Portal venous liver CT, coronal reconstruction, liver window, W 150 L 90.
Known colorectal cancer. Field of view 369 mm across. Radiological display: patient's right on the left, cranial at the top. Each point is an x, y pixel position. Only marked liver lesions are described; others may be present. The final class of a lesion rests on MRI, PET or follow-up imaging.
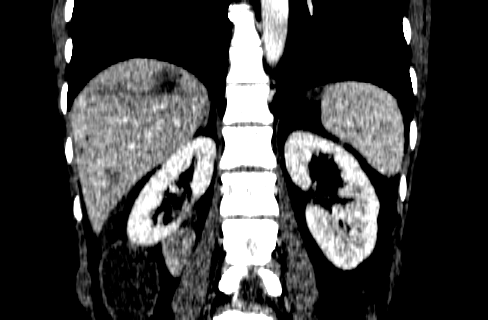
Description: Two focal liver lesions are marked on this plane. (1) 25 x 25 mm rounded heterogeneous lesion in the right liver lobe, subcapsular, at (167, 78). (2) 14 x 10 mm oval hypoattenuating lesion in the right liver lobe, with the plane passing through its anterior margin, at (114, 173). Most of lesion 1 measures between 15 and 60 HU, relative to about 95 HU in the background liver. Its center has lower attenuation than its periphery.
IMPRESSION: Two liver lesions in the right lobe, the larger 25 mm on this plane.
Outcome: Both were classed as malignant on MRI, PET or follow-up.